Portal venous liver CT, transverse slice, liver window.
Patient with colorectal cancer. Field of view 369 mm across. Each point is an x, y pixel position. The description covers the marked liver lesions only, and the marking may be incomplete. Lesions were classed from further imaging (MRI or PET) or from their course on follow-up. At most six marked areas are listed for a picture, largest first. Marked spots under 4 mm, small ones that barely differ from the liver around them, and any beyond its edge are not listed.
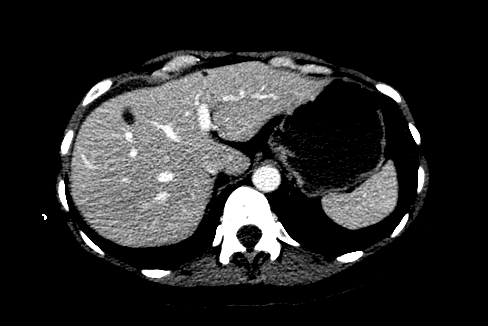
Liver: At least two marked liver lesions are seen on this slice. (1) 11 by 7 mm markedly hypoattenuating lesion in the right lobe, at (127, 116). (2) 6 mm hypoattenuating focal lesion in the liver, at (205, 74). Lesion 2 is under 1 cm, too small to characterize on CT. Lesion 1 measures about 15 HU relative to about 105 HU in the background liver. It is well defined.
Conclusion: Multiple liver lesions, up to 11 mm here.
Outcome: Both were benign.